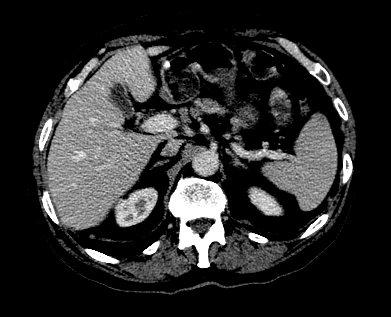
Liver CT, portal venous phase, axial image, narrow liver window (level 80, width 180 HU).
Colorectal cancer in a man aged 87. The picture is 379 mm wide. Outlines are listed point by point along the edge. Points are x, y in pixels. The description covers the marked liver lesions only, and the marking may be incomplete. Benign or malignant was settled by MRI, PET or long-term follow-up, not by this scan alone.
Findings: No focal liver lesion is marked on this slice. Liver attenuation is about 95 HU.